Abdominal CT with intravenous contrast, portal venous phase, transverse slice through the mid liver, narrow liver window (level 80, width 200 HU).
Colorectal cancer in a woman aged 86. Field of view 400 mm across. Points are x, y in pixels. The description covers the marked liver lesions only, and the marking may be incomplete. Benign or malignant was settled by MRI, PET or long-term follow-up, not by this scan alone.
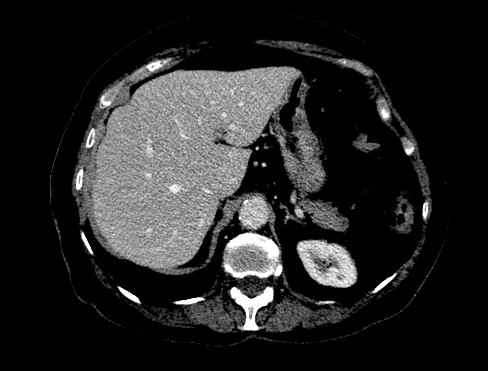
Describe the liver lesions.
No liver lesion is outlined on this slice. The liver measures about 100 HU.